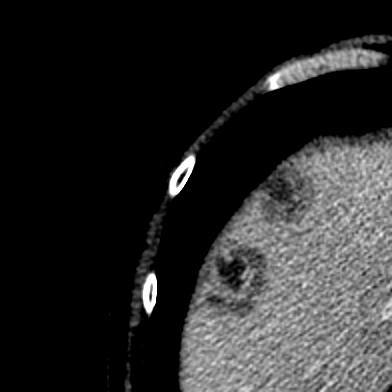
Portal venous abdominal CT, magnified axial image, liver window.
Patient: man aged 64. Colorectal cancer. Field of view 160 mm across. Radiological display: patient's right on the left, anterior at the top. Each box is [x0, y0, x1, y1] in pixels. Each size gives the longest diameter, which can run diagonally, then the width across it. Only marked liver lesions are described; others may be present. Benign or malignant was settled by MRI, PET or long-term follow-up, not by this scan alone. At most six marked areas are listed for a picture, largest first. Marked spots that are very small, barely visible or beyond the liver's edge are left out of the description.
Description: This slice shows at least two marked liver lesions. (1) Round heterogeneous lesion, 29 by 27 mm, in the right hepatic lobe, within [204, 248, 267, 315]. (2) 27 by 22 mm heterogeneous focal lesion in the liver, subcapsular, mostly 50 to 80 HU, within [262, 164, 313, 225]. Most of lesion 1 measures between 40 and 90 HU, relative to about 110 HU in the background liver.
Conclusion: Multiple liver lesions, up to 29 mm here.
Outcome: On further imaging or long-term follow-up, both proved benign.